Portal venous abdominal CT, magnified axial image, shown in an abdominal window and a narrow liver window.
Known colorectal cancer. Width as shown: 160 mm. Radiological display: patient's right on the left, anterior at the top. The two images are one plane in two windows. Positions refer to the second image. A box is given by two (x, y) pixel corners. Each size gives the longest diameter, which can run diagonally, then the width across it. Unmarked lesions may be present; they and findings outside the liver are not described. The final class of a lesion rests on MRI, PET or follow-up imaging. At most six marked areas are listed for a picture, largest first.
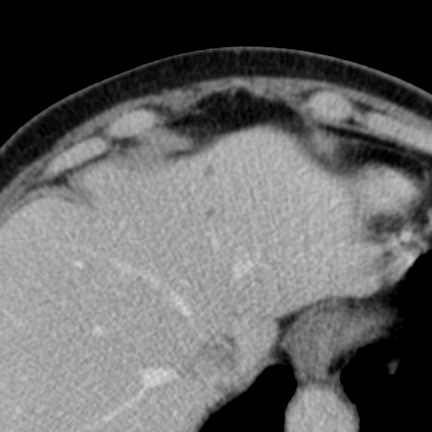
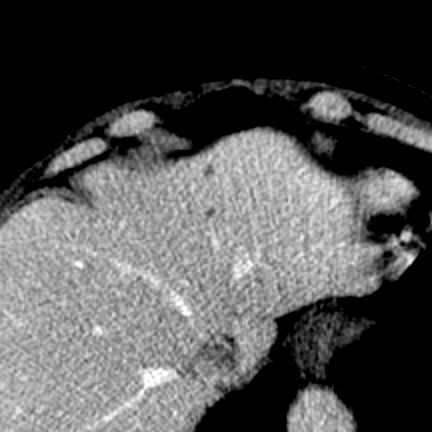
{"findings": "Two focal liver lesions are marked on this slice. (1) 8 by 4 mm hypoattenuating focal lesion in the liver, within (202, 204)-(217, 223). (2) 6 by 4 mm hypoattenuating focal lesion in the left lobe, within (202, 164)-(215, 177).", "appearance": "They are under 1 cm, too small to characterize on CT.", "impression": "Two liver lesions, the larger 8 mm on this slice.", "outcome": "MRI, PET or follow-up imaging showed both to be benign."}